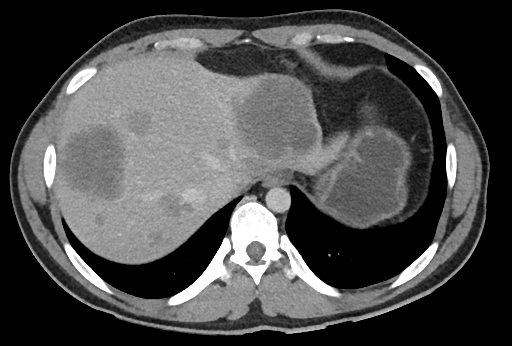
Abdominal CT, portal venous phase, axial, coronal and sagittal views through a lesion, soft-tissue window, W 400 L 40.
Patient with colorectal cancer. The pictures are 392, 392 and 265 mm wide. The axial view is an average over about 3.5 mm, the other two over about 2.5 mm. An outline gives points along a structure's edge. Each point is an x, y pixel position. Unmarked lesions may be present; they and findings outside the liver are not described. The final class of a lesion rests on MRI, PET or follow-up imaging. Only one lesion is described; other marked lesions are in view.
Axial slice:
Heterogeneous lesion in the liver, extending to the liver capsule, about 7.6 x 7.3 cm. Most of it measures between 20 and 40 HU, relative to about 85 HU in the background liver. Its outline runs through 269,76 295,79 309,90 312,121 318,131 317,142 302,156 265,160 261,164 265,168 257,169 243,161 254,158 261,164 257,155 235,137 236,113 232,101 235,98 242,102 262,79.
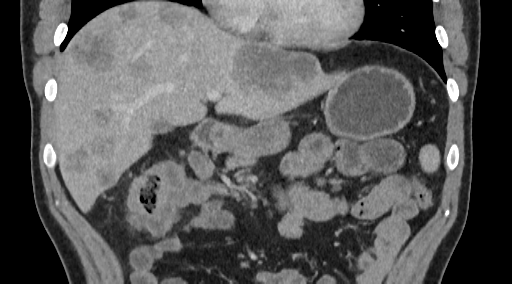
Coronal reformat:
6.6 x 4.6 cm. Outline: 244,39 275,42 286,50 303,50 304,52 309,52 310,55 316,58 317,73 308,81 297,82 295,87 287,90 286,93 266,93 262,88 240,87 232,74 235,66 234,56.
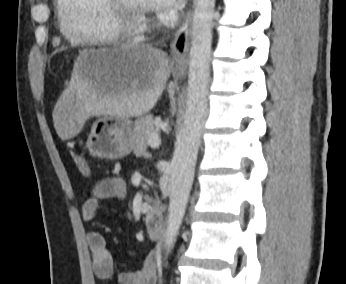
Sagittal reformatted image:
6.5 x 4.2 cm. Outline: 129,41 145,42 156,52 160,63 156,82 150,88 146,88 145,90 131,90 130,93 125,93 124,95 98,95 97,91 92,88 88,82 81,79 77,73 76,64 81,50 113,47 114,44.
Conclusion: Across all its slices, the lesion extends 6.7 cm transverse, 7.2 cm anteroposterior and 4.6 cm craniocaudal, with a volume of about 95 mL.
Result of further work-up: Malignant.